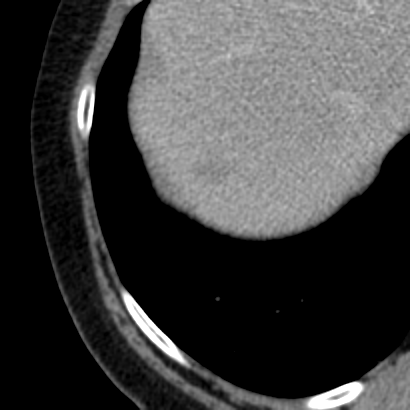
Abdominal CT with intravenous contrast, magnified axial image, soft-tissue window.
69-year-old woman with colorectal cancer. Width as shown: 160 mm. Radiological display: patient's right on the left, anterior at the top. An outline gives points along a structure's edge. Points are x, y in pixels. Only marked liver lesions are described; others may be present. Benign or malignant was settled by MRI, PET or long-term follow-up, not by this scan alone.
Oval hypoattenuating lesion in the right hepatic lobe, about 19 x 10 mm. It measures about 65 HU relative to about 85 HU in the background liver. Its outline runs through 204,156 213,156 225,162 235,173 215,185 200,181 188,171 188,166 192,160 199,160. It proved malignant.